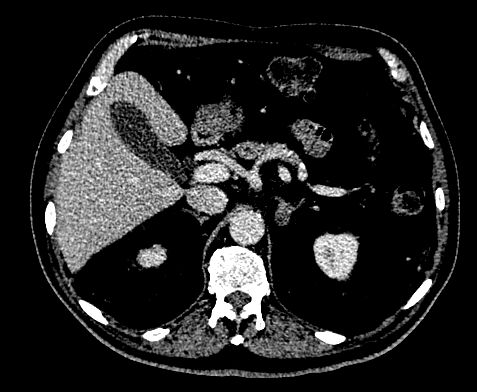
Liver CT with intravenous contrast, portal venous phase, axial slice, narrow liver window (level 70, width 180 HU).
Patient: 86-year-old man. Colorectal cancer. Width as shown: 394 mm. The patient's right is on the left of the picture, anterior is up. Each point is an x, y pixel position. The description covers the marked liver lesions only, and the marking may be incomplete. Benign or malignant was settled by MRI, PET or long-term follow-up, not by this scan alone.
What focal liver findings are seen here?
No focal lesion was marked in the liver shown.